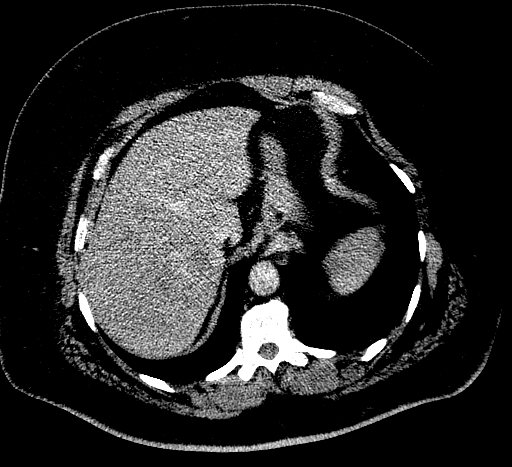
Liver CT, transverse slice, liver window, W 180 L 40.
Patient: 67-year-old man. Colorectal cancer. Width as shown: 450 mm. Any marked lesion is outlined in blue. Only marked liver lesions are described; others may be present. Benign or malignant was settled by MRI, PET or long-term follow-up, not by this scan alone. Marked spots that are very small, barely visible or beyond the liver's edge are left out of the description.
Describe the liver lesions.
No focal lesion was marked in the liver shown.